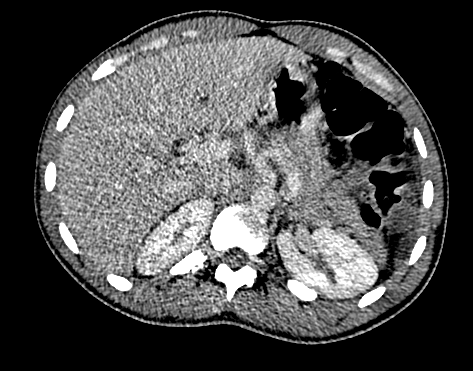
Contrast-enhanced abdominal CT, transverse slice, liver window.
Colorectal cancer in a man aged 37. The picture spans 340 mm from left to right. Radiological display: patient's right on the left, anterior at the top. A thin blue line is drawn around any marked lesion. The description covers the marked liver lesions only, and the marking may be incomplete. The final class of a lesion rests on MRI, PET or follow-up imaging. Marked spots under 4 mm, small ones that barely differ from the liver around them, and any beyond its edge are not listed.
Liver: No liver lesion is outlined on this slice. The liver measures about 85 HU.